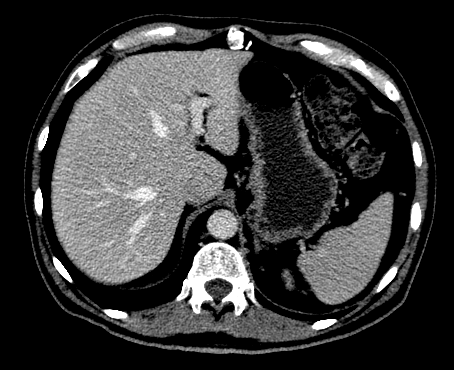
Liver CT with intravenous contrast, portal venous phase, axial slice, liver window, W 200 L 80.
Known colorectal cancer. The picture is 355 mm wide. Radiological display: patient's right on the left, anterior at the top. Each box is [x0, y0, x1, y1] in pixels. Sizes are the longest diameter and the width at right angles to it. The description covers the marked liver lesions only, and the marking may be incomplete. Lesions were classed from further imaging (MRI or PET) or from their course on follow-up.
No focal lesion was marked in the liver shown. Liver attenuation is about 100 HU.